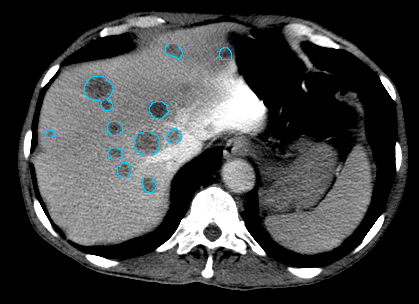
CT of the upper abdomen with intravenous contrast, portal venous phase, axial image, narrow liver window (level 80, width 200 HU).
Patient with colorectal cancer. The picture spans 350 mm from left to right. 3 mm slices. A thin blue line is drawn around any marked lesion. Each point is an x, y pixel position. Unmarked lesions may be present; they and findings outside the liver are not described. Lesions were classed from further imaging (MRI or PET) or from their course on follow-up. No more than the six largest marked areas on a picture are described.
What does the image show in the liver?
This slice shows 11 marked areas in the liver. Areas 2 and 4 join outside this slice. (1) 31 by 23 mm hypoattenuating lesion in the right lobe, at (98, 88). (2) Round hypoattenuating lesion, 21 by 19 mm, in the liver, at (146, 143). (3) Round hypoattenuating lesion, 14 by 14 mm, in the liver, at (158, 109). (4) Rounded hypoattenuating focal lesion, 11 by 11 mm, in the right lobe, at (124, 170). (5) 13 by 10 mm ovoid hypoattenuating focal lesion in the right lobe, at (149, 185). (6) 11 by 10 mm rounded hypoattenuating lesion in the liver, at (174, 136).
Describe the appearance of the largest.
Area 1's attenuation is about 45 HU; the background liver is about 90 HU.
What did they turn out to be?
Those listed were classed as malignant on MRI, PET or follow-up.